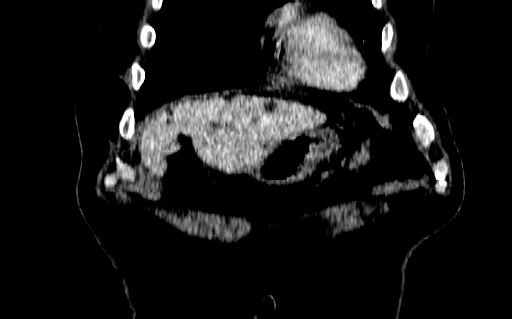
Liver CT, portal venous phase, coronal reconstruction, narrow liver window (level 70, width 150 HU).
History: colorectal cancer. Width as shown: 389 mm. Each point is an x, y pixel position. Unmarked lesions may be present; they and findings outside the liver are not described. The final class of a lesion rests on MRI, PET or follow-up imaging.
{"findings": "Five focal liver lesions are marked on this plane. (1) 1.2 x 0.9 cm markedly hypoattenuating focal lesion in the left liver lobe, at (270, 107). (2) 0.7 cm hypoattenuating lesion in the left lobe, at (213, 123). (3) 0.6 cm hypoattenuating lesion in the left hepatic lobe, at (228, 99). (4) Hypoattenuating lesion, 0.6 cm, in the liver, at (168, 120). (5) 0.6 x 0.4 cm hypoattenuating focal lesion in the liver, at (170, 113). Lesions 2, 3, 4 and 5 are too small to characterize on this CT alone.", "appearance": "Lesion 1's attenuation is about 20 HU; the background liver is about 90 HU. Its margin is well defined.", "impression": "Multiple liver lesions, up to 1.2 cm here. All are hypoattenuating to the liver.", "outcome": "All of them were benign."}